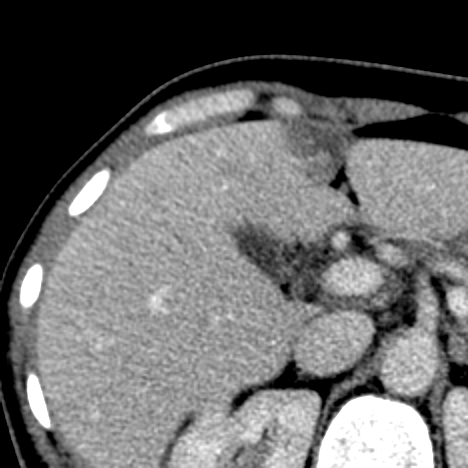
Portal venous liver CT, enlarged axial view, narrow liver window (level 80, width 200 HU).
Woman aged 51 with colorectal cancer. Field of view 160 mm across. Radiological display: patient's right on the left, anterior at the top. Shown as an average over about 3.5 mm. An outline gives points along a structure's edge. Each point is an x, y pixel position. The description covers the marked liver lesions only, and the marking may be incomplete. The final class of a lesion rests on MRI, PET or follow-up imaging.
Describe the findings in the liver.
There is an oval heterogeneous lesion in the left lobe, measuring about 2.4 x 1.7 cm.
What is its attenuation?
Most of it measures between 45 and 70 HU, relative to about 105 HU in the background liver.
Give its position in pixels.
Outline: 300,118 327,124 347,140 347,159 333,177 316,179 310,164 292,153 286,139 288,124.
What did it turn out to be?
It proved benign.